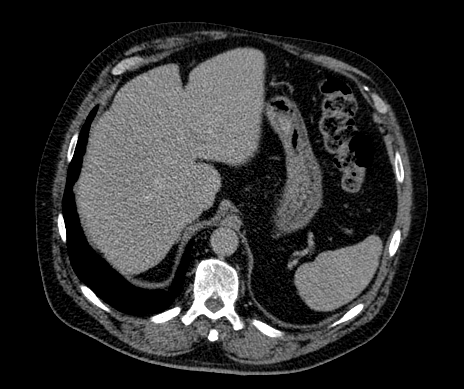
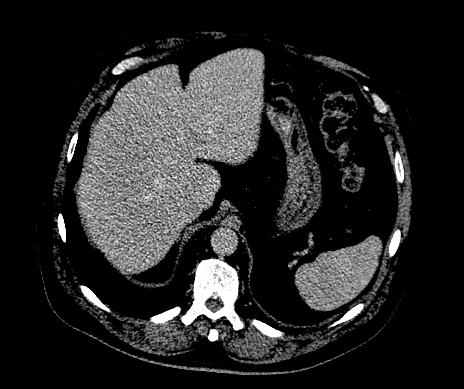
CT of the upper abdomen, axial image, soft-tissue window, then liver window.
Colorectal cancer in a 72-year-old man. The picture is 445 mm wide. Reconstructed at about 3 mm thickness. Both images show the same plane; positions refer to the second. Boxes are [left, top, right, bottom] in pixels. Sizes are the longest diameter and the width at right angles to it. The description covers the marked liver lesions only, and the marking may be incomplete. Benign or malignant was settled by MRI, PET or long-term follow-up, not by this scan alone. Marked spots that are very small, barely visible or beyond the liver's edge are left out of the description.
Description: No focal lesion was marked in the liver shown.